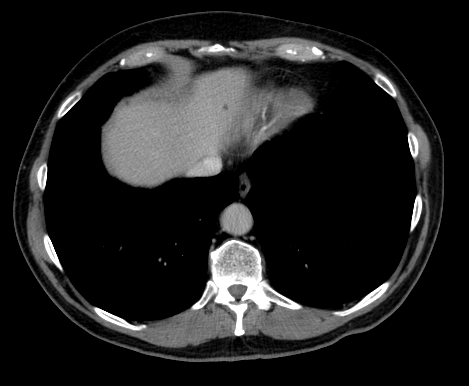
CT of the liver, portal venous phase, 5 axial slices from superior to inferior, soft-tissue window, W 360 L 60.
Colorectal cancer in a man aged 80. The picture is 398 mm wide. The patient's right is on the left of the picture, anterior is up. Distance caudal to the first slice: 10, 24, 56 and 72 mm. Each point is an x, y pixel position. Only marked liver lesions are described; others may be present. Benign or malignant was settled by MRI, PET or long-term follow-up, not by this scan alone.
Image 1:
There is a hypoattenuating lesion in the left lobe, measuring about 8 x 6 mm. It is too small to characterize. It lies at (225, 106).
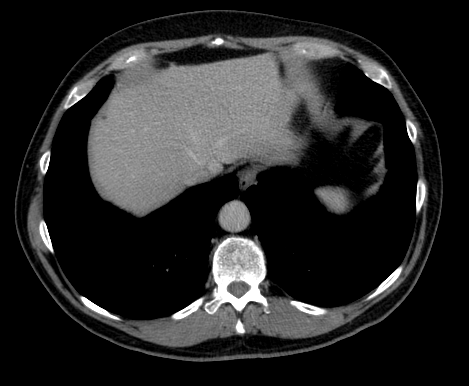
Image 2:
There is a hypoattenuating lesion in the right liver lobe, measuring about 4 mm. It is under 1 cm, too small to characterize on CT. Position: (103, 117).
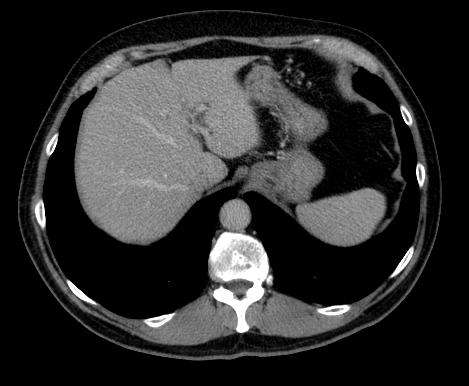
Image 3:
No focal liver lesion is marked on this slice.
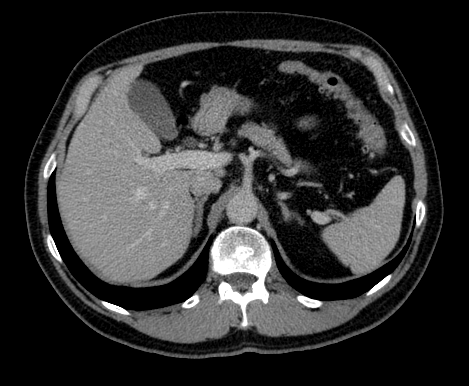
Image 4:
No focal lesion was marked in the liver shown.
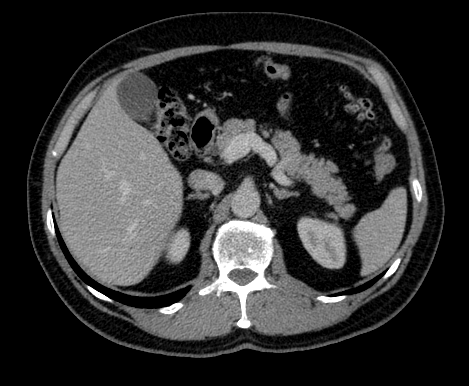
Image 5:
No liver lesion was outlined on this slice.
Impression: The scan shows two marked liver lesions, one in each lobe.
Outcome: Both were classed as benign on MRI, PET or follow-up.